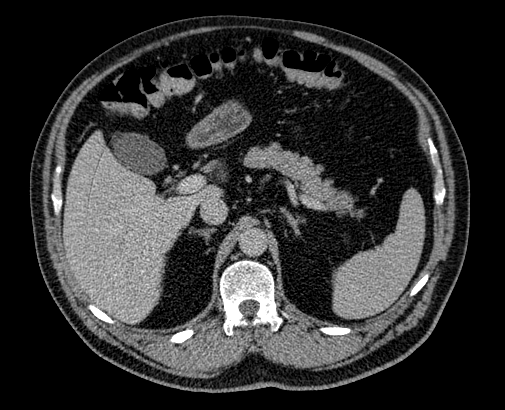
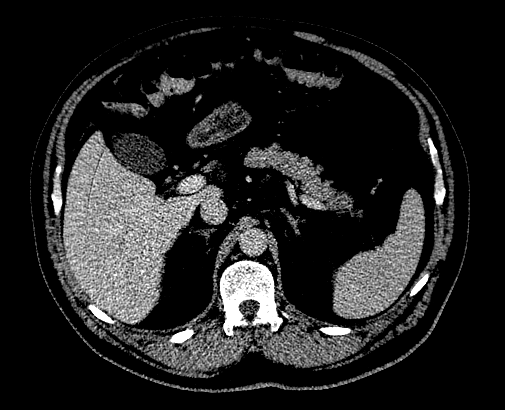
Portal venous abdominal CT, axial image, shown in an abdominal window and a narrow liver window.
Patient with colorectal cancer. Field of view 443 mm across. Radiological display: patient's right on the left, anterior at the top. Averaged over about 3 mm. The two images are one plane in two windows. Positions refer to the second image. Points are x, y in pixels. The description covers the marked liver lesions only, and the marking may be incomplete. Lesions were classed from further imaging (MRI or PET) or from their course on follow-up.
Description: No focal liver lesion is marked on this slice.